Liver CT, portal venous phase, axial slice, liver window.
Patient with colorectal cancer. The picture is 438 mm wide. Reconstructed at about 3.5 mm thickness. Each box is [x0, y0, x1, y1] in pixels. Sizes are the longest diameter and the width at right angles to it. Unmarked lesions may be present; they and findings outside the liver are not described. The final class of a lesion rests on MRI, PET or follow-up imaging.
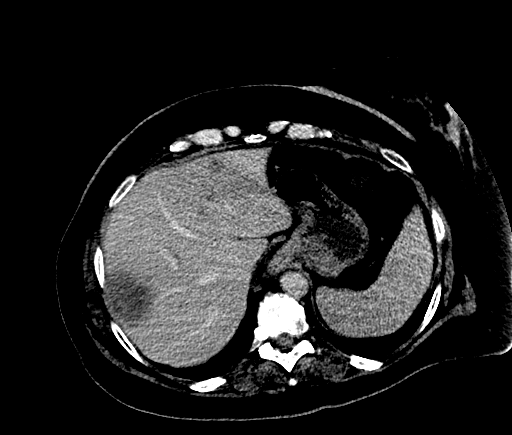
{"findings": "Two marked liver lesions are seen on this slice. (1) 4.9 x 4.3 cm hypoattenuating mass in the right hepatic lobe, within [107, 273, 155, 328]. (2) 1.0 x 0.8 cm hypoattenuating lesion in the liver, about 60 HU, within [212, 160, 222, 170].", "appearance": "Lesion 1 has about 35 HU lower attenuation than the background liver (50 versus 85 HU).", "impression": "Two liver lesions, the larger 4.9 cm on this slice.", "outcome": "Both were classed as benign on MRI, PET or follow-up."}